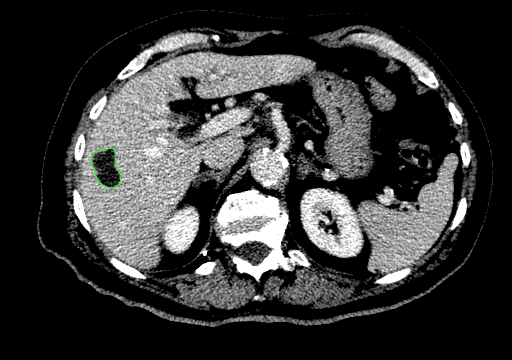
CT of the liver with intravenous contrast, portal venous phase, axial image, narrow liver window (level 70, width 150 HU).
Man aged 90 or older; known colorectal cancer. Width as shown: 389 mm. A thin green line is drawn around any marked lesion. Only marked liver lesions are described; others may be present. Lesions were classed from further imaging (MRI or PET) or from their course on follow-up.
Findings: There is a markedly hypoattenuating lesion in the right lobe, measuring about 30 by 23 mm. Its attenuation is about 10 HU; the background liver is about 95 HU. Its margin is well defined.
Impression: Markedly hypoattenuating lesion of 30 mm in the right lobe.
Outcome: Benign lesion.